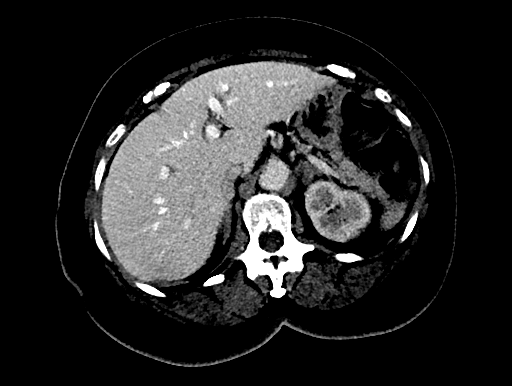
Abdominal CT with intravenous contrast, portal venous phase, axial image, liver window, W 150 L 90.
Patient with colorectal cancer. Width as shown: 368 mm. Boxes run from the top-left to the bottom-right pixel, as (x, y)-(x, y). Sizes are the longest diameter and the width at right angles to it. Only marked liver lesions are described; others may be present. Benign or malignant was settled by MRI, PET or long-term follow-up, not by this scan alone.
Findings: Mildly hypoattenuating lesion in the right hepatic lobe, about 4 x 2 mm. It is too small to characterize. Its bounding box is (203, 193)-(205, 197).
IMPRESSION: Mildly hypoattenuating lesion in the right hepatic lobe, up to 4 mm here.
Outcome: MRI, PET or follow-up imaging showed it to be benign.